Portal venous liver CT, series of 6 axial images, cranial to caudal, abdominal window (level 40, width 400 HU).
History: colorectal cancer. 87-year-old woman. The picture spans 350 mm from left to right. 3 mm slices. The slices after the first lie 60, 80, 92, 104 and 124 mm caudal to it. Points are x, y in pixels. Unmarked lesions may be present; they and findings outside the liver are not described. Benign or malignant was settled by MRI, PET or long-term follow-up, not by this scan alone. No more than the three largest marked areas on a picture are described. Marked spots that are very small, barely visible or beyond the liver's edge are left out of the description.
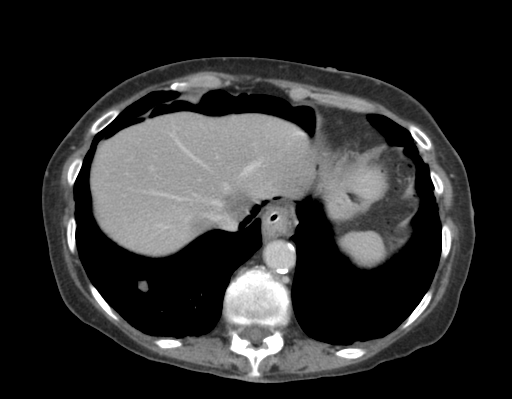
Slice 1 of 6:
This slice shows at least two marked liver lesions. (1) 21 x 16 mm oval hypoattenuating focal lesion in the liver, subcapsular, with the slice passing through its superior margin, at (239, 204). (2) Hypoattenuating lesion, 13 x 10 mm, in the liver, subcapsular, at (197, 227). Lesion 1's attenuation is about 35 HU; the background liver is about 95 HU. Both were classed as malignant.
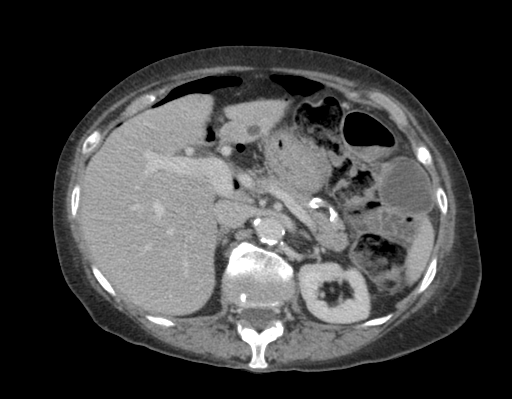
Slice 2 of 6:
There is a hypoattenuating focal lesion in the left lobe, measuring about 10 x 8 mm. Position: (253, 131). It proved malignant.
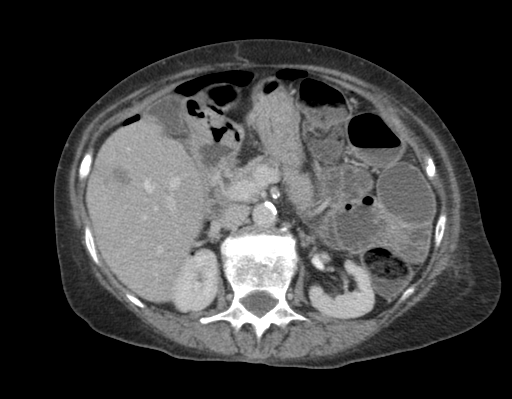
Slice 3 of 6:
Oval hypoattenuating lesion in the right lobe, about 18 x 13 mm. This slice passes through the superior margin of the lesion. Its attenuation is about 55 HU; the background liver is about 95 HU. It proved malignant.
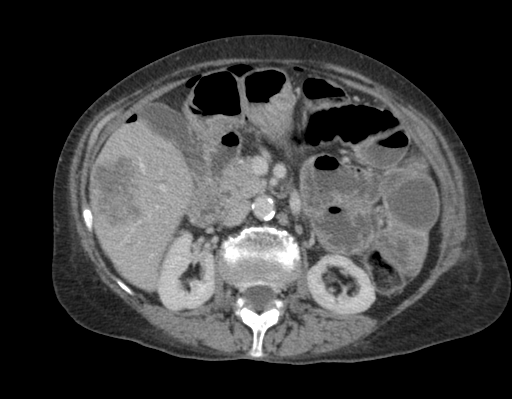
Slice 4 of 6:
A heterogeneous lesion is seen in the right liver lobe; it measures about 48 x 38 mm on this slice. Most of it measures between 35 and 65 HU, relative to about 95 HU in the background liver. It proved to be malignant.
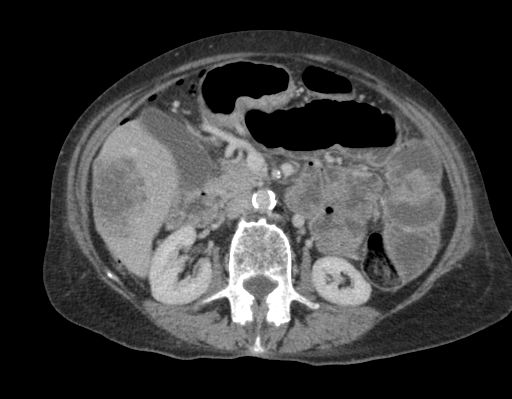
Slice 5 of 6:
Ovoid heterogeneous mass lesion in the right liver lobe, extending to the liver capsule, about 56 x 41 mm. Its attenuation varies from about 25 to 65 HU, relative to about 95 HU in the background liver. It proved to be malignant.
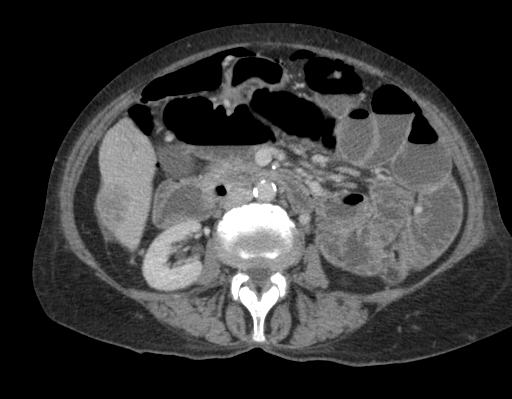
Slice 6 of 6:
There is a hypoattenuating focal lesion in the right hepatic lobe, measuring about 23 x 18 mm. This is a slice through the inferior margin of the lesion. It measures about 55 HU relative to about 95 HU in the background liver. It proved to be malignant.
Conclusion: These slices show four marked liver lesions in both lobes. The largest has a longest axial diameter of 58 mm over all slices and a craniocaudal extent of 54 mm; its volume is about 49 mL.
Outcome: All of them were malignant.